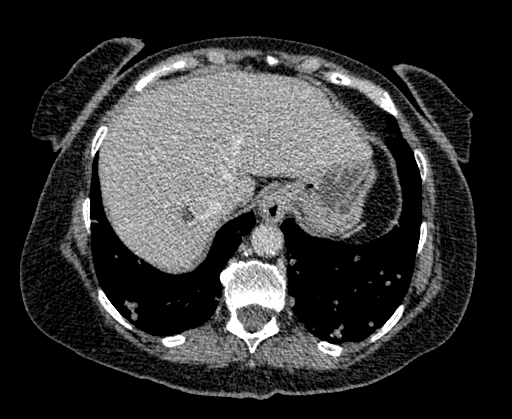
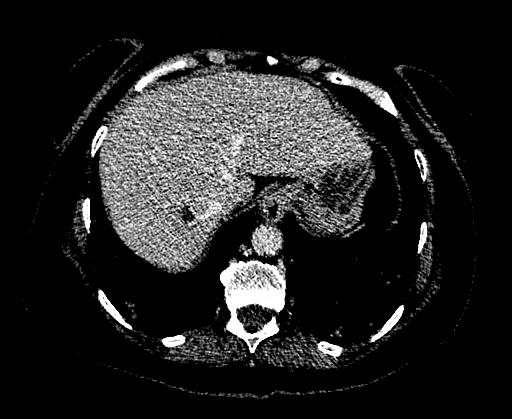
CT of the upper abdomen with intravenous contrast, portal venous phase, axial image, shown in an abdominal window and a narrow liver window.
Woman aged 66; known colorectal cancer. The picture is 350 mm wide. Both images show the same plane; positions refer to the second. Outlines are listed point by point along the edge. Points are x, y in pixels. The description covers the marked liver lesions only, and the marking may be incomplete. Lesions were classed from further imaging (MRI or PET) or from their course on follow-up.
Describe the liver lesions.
There is an ovoid hypoattenuating lesion in the right liver lobe, measuring about 13 x 7 mm.
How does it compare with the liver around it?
Its attenuation is about 10 HU; the background liver is about 95 HU. It is well circumscribed.
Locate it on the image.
Its edge follows 187,205 191,208 193,216 191,221 184,223 183,208.
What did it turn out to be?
It was classed as benign on MRI, PET or follow-up.